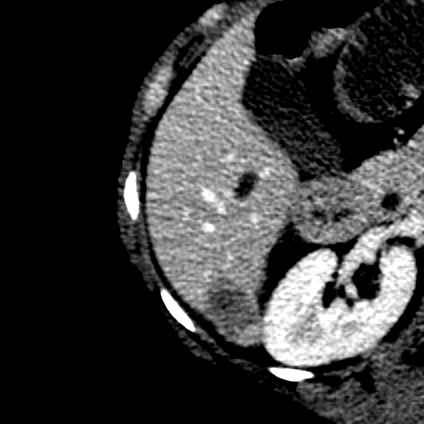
Portal venous CT of the liver, magnified axial image through the inferior part of the liver, narrow liver window (level 90, width 150 HU).
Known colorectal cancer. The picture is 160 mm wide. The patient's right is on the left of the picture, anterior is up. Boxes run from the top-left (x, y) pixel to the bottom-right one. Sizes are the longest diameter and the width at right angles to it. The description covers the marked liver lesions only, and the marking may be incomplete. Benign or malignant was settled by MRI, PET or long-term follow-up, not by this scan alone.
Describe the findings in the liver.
Two marked liver lesions are seen on this slice.
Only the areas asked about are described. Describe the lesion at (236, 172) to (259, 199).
Ovoid hypoattenuating focal lesion in the right hepatic lobe, in its inferior part, about 1.2 x 0.8 cm. It has about 80 HU lower attenuation than the background liver (25 versus 105 HU). It is well defined. It was classed as benign.
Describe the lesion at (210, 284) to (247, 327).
Hypoattenuating lesion in the right hepatic lobe, inferiorly, posteriorly, about 1.9 x 1.4 cm. It measures about 60 HU relative to about 100 HU in the background liver. It proved malignant.